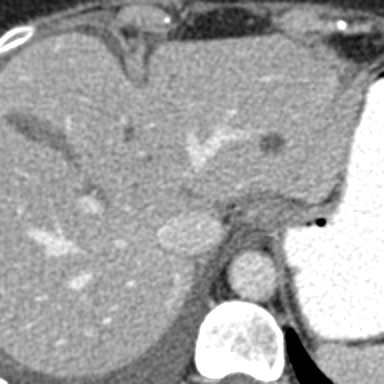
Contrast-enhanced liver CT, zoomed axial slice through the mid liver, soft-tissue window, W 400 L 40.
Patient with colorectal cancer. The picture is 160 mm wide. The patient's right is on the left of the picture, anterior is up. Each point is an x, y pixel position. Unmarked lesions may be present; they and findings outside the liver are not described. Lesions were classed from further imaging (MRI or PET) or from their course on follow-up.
{"findings": "Ovoid markedly hypoattenuating focal lesion in the left lobe, about 1.4 x 1.0 cm.", "appearance": "It has about 90 HU lower attenuation than the background liver (10 versus 100 HU). It is well circumscribed.", "position": "It lies at (272, 143).", "impression": "Ovoid markedly hypoattenuating focal lesion in the left lobe, 1.4 cm on this slice.", "outcome": "Benign."}